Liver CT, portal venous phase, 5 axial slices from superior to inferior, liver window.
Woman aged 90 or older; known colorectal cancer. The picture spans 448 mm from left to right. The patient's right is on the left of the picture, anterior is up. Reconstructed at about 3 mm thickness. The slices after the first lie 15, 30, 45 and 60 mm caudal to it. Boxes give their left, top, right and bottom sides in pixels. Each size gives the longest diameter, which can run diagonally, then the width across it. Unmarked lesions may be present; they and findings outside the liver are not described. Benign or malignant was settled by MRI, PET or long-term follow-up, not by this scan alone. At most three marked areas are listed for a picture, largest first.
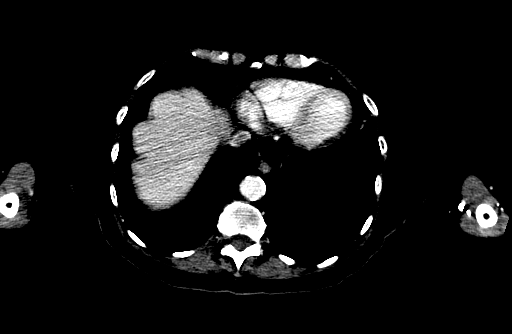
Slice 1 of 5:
No focal liver lesion is marked on this slice.
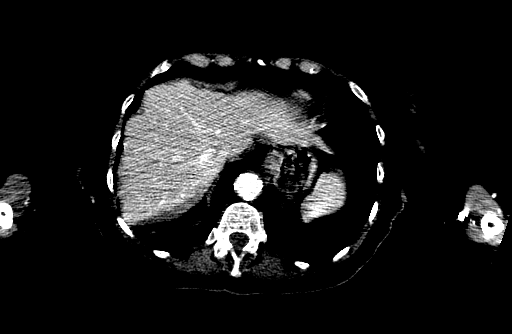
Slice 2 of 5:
No focal liver lesion is marked on this slice.
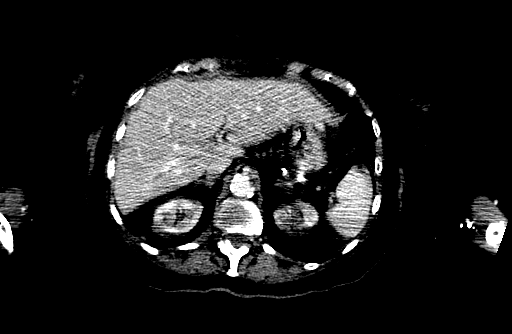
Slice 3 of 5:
No focal liver lesion is marked on this slice.
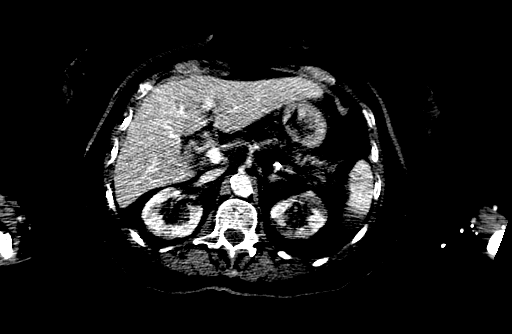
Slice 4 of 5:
No liver lesion is outlined on this slice.
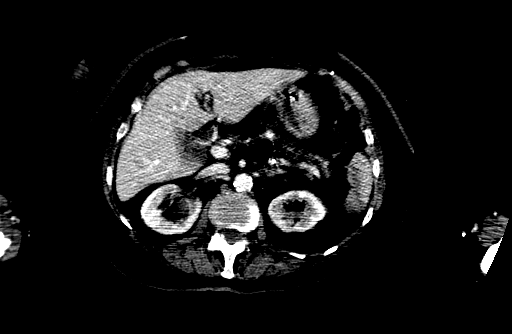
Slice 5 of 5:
No focal liver lesion is marked on this slice.
IMPRESSION: No liver lesion was marked on any slice.